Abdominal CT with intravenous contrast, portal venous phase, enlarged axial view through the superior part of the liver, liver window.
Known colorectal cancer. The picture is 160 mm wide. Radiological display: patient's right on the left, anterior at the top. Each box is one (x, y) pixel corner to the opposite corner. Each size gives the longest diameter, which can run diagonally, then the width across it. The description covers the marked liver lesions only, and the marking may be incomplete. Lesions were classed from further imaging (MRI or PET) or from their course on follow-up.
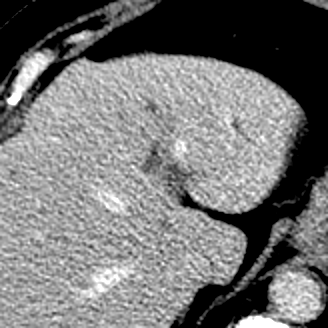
- Findings: Hypoattenuating lesion in the left lobe, about 5 x 3 mm.
- Appearance: It is under 1 cm, too small to characterize on CT.
- Position: It lies within (232, 120) to (237, 129).
- Impression: Hypoattenuating lesion of 5 mm in the left lobe.
- Outcome: MRI, PET or follow-up imaging showed it to be benign.